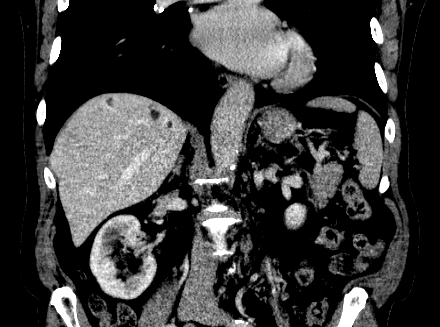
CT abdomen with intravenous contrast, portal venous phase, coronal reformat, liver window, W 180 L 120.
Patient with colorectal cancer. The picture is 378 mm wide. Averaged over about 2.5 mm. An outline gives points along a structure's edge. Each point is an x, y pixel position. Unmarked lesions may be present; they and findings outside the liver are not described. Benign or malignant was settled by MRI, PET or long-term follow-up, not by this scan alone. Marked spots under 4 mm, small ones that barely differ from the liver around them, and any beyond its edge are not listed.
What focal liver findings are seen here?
At least three marked liver lesions are seen on this plane. (1) Oval hypoattenuating focal lesion, 1.3 x 0.8 cm, in the right lobe, outline 152,105 154,107 157,107 159,111 157,119 153,119 150,113. (2) Hypoattenuating lesion, 0.8 x 0.6 cm, in the right hepatic lobe, subcapsular, outline 108,95 111,95 113,99 112,103 108,103 106,101. (3) 0.7 cm hypoattenuating lesion in the liver, outline 169,120 172,120 172,126 167,126 167,121.
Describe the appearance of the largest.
Lesion 1 measures about 60 HU relative to about 145 HU in the background liver. It is well circumscribed.
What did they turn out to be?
MRI, PET or follow-up imaging showed all of them to be benign.